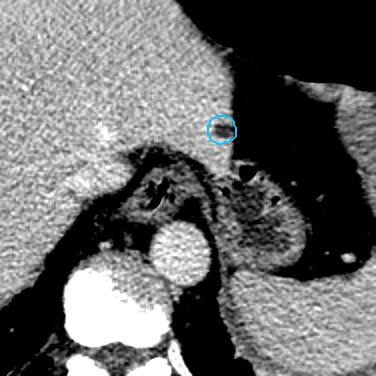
Liver CT, portal venous phase, enlarged part of an axial slice, liver window.
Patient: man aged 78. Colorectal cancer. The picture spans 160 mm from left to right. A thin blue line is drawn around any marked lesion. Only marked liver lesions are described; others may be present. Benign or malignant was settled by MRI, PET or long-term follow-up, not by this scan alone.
Liver: A hypoattenuating lesion is seen in the left liver lobe, subcapsular; it measures about 9 mm on this slice. It is too small to characterize.
IMPRESSION: Hypoattenuating lesion of 9 mm in the left liver lobe.
Outcome: MRI, PET or follow-up imaging showed it to be benign.